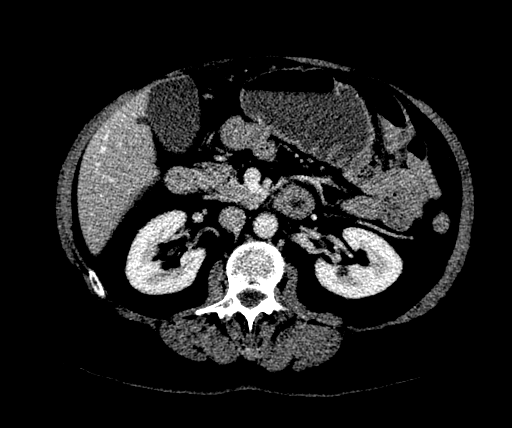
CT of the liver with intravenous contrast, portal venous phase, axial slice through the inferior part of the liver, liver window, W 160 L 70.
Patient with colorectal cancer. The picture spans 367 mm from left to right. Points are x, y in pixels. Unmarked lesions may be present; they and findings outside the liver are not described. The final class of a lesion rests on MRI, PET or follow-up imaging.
FINDINGS: A hypoattenuating lesion is seen in the liver; it measures about 9 x 5 mm on this slice. It is too small to characterize on this CT alone. Location on the image: (142, 120).
Summary: Hypoattenuating lesion in the liver, 9 mm on this slice.
Outcome: On further imaging or long-term follow-up, it proved benign.